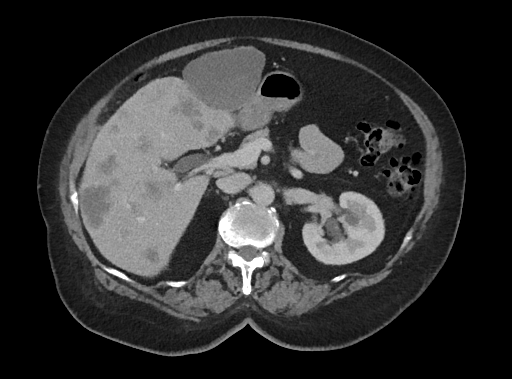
Portal venous CT of the liver, three planes through one lesion, soft-tissue window, W 400 L 40.
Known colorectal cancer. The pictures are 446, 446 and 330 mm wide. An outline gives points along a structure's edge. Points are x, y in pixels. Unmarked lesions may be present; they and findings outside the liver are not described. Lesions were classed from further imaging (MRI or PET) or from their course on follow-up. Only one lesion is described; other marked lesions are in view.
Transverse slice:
There is a markedly hypoattenuating lesion mostly in the left hepatic lobe, extending to the liver capsule, measuring about 7.1 x 5.4 cm. It has about 65 HU lower attenuation than the background liver (15 versus 80 HU). Its edge follows 242,47 255,49 263,56 263,62 259,68 260,75 256,80 256,95 248,103 235,107 231,110 214,107 208,103 198,100 191,93 191,89 186,81 186,69 196,59 203,55 216,51 232,50.
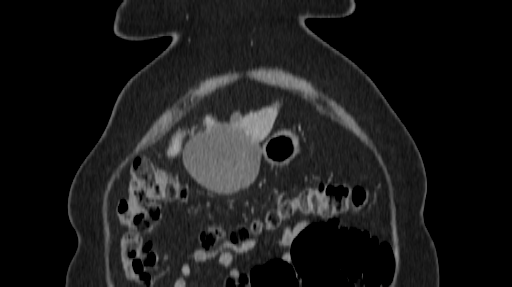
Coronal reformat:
7.0 x 5.6 cm. Its edge follows 219,124 235,124 240,129 245,129 252,134 250,136 261,152 257,161 257,171 249,185 206,187 198,183 198,178 193,176 190,166 185,162 182,152 187,151 187,143 196,135 207,133.
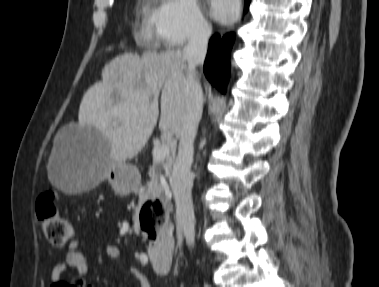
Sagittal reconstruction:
5.9 x 5.9 cm. Its edge follows 68,124 88,124 106,135 108,156 110,157 108,160 110,161 105,164 107,165 105,178 100,180 98,185 94,187 57,187 51,183 47,166 50,162 50,154 54,150 54,143 57,141 56,136.
Summary: Over all slices, the lesion is 8.4 x 6.6 x 5.6 cm in extent (transverse x anteroposterior x craniocaudal), about 110 mL.
Result of further work-up: Malignant.